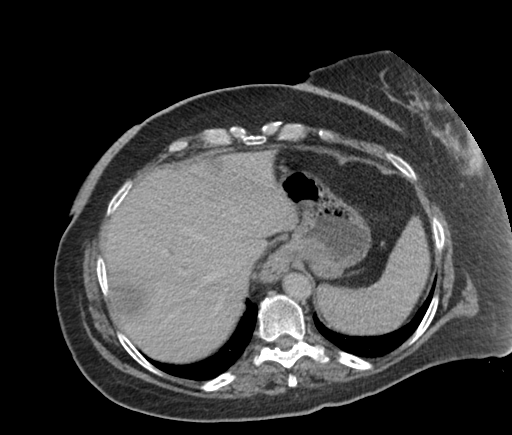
Liver CT with intravenous contrast, portal venous phase, axial, coronal and sagittal views through a lesion, abdominal window (level 40, width 400 HU).
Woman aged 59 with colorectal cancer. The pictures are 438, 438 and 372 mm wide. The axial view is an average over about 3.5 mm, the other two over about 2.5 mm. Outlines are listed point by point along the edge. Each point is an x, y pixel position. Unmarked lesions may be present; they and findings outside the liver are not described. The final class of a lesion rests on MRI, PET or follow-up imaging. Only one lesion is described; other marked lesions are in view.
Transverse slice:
A rounded hypoattenuating focal lesion is seen in the liver; it measures about 14 by 13 mm on this slice. It has about 25 HU lower attenuation than the background liver (55 versus 80 HU). Its edge follows (212, 159) (220, 159) (223, 161) (224, 167) (221, 172) (216, 174) (212, 172) (210, 166) (210, 162).
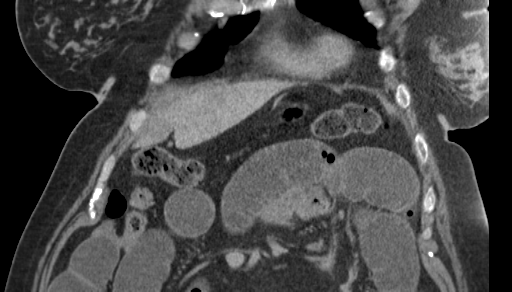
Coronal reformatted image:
13 by 12 mm. Its outline runs through (213, 90) (223, 91) (224, 97) (222, 101) (219, 101) (218, 103) (216, 103) (215, 101) (211, 100) (210, 95).
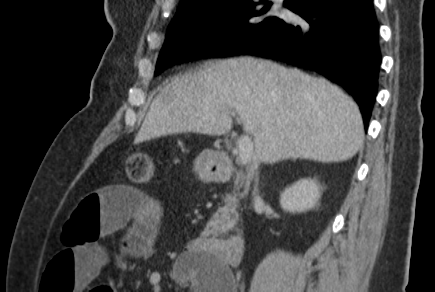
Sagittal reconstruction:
14 by 12 mm. Its edge follows (167, 88) (172, 90) (174, 94) (172, 100) (168, 101) (167, 103) (162, 103) (159, 100) (159, 94) (161, 90) (166, 90).
Conclusion: Over all its slices, the lesion spans 13 mm transverse, 14 mm anteroposterior and 13 mm craniocaudal, volume about 1.1 mL.
Outcome: It was classed as benign on MRI, PET or follow-up.